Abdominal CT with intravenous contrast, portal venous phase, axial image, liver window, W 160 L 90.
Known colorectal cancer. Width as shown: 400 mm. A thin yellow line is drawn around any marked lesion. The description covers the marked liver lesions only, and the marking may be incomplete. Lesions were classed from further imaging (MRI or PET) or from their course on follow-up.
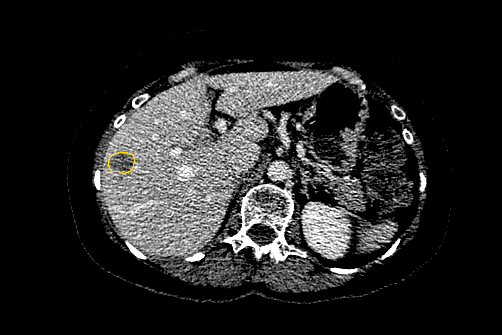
Liver: This slice shows a hypoattenuating lesion of about 21 x 16 mm in the right liver lobe. This is a slice through the superior margin of the lesion. It measures about 65 HU relative to about 105 HU in the background liver.
Summary: Hypoattenuating lesion in the right liver lobe, up to 21 mm here.
Outcome: Malignant lesion.